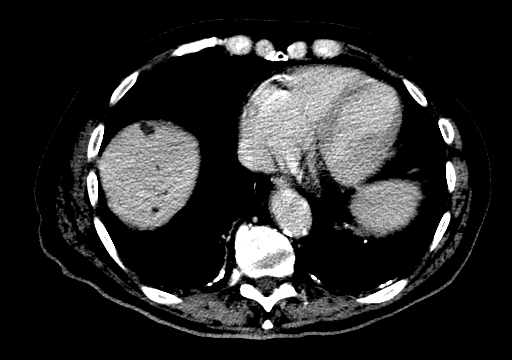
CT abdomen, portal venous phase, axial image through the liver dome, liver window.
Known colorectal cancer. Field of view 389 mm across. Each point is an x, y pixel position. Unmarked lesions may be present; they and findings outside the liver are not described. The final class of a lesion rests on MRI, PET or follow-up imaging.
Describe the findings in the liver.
This slice shows four marked liver lesions.
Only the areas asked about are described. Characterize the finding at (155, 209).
Hypoattenuating lesion in the right liver lobe, near the dome, about 0.6 cm. It is under 1 cm, too small to characterize on CT. MRI, PET or follow-up imaging showed it to be benign.
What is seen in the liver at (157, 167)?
Hypoattenuating focal lesion in the right lobe, near the dome, about 0.6 x 0.4 cm. It is too small to characterize. It proved benign.
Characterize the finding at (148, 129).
Rounded hypoattenuating lesion in the right hepatic lobe, near the hepatic dome, subcapsular, about 1.4 x 1.2 cm. Its attenuation is about 20 HU; the background liver is about 85 HU. It proved benign.